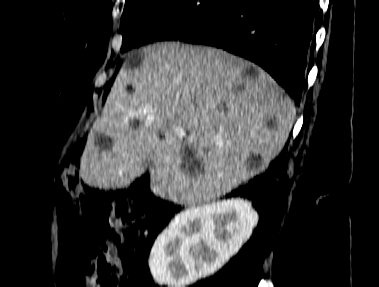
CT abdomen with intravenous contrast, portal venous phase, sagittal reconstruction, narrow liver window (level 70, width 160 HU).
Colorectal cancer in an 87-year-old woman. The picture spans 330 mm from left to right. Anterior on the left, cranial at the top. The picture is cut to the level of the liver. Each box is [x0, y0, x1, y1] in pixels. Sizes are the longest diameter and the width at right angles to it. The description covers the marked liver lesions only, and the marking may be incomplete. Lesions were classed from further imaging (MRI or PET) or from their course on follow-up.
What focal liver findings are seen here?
This plane shows 12 marked liver lesions.
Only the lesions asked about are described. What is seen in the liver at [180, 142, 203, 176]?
Ovoid hypoattenuating lesion in the right hepatic lobe, about 32 x 22 mm. It has about 40 HU lower attenuation than the background liver (40 versus 80 HU). It proved malignant.
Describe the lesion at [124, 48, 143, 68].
Hypoattenuating lesion in the liver, subcapsular, about 21 x 16 mm. It has about 50 HU lower attenuation than the background liver (30 versus 80 HU). It proved to be malignant.
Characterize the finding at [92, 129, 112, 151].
Oval hypoattenuating lesion in the liver, about 21 x 16 mm. Its attenuation is about 40 HU; the background liver is about 80 HU. It was classed as malignant.